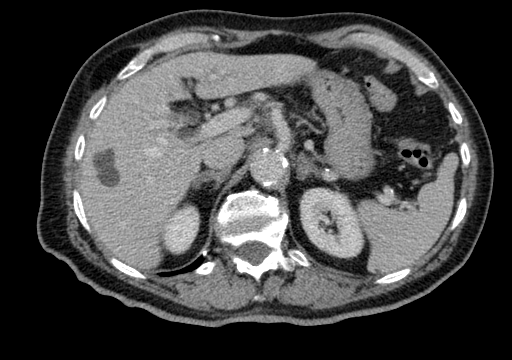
Liver CT, portal venous phase, axial, coronal and sagittal views through a lesion, soft-tissue window, W 350 L 50.
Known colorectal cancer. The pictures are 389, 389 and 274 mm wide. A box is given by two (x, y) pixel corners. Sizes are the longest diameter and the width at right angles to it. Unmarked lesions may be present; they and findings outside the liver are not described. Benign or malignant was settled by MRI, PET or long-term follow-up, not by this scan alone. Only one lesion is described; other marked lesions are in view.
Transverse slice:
A markedly hypoattenuating lesion is seen in the right liver lobe; it measures about 30 by 23 mm on this slice. It has about 85 HU lower attenuation than the background liver (10 versus 95 HU). It is well circumscribed. Position: (92, 149)-(119, 186).
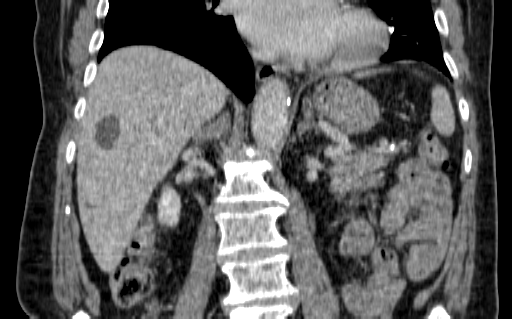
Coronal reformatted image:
30 by 20 mm. Location on the image: (95, 113)-(119, 149).
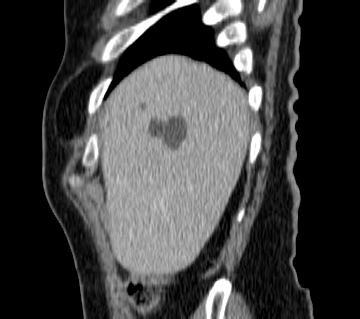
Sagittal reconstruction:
30 by 29 mm. Its bounding box is (149, 113)-(186, 149).
Summary: Over all its slices, the lesion spans 22 mm transverse, 29 mm anteroposterior and 28 mm craniocaudal, volume about 7.3 mL.
Result of further work-up: It proved benign.